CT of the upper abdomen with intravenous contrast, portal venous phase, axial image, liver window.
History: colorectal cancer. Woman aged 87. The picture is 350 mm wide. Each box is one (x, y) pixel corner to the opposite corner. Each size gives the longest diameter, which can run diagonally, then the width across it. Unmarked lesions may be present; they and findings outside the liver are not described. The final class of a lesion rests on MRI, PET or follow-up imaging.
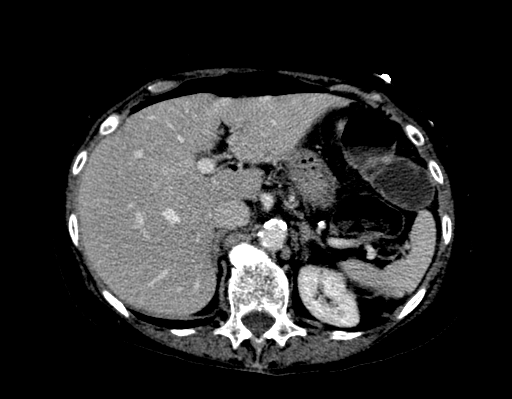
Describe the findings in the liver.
A mildly hypoattenuating lesion is seen in the left liver lobe; it measures about 7 mm on this slice.
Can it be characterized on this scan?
It is under 1 cm, too small to characterize on CT.
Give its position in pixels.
Position: (264, 149) to (272, 158).
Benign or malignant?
On further imaging or long-term follow-up, it proved malignant.